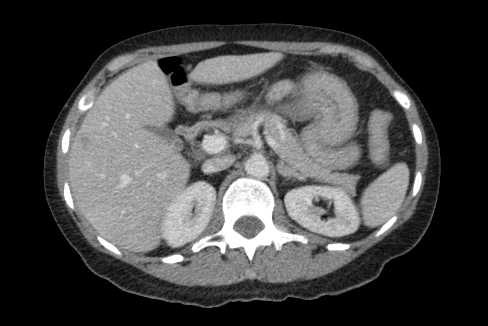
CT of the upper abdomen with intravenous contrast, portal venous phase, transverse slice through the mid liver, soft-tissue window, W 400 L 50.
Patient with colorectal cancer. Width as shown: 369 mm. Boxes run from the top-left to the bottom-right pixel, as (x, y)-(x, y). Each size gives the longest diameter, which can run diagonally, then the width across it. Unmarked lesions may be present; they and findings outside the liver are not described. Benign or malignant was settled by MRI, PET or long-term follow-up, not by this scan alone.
Round hypoattenuating lesion in the right lobe, about 1.0 x 1.0 cm. This is a slice through the superior margin of the lesion. It has about 30 HU lower attenuation than the background liver (75 versus 105 HU). Its bounding box is (80, 134)-(92, 147). It proved malignant.